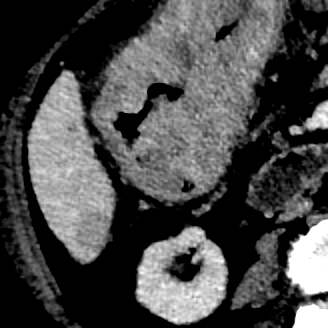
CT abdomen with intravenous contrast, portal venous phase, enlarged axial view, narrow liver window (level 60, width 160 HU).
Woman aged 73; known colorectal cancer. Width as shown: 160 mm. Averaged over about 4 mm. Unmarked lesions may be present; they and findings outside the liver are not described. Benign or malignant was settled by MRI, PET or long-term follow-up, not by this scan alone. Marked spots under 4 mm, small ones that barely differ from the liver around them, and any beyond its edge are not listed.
Findings: This slice shows a mildly hypoattenuating lesion of about 20 x 16 mm in the right lobe, subcapsular. Its attenuation is about 70 HU; the background liver is about 85 HU.
Impression: Mildly hypoattenuating lesion in the right lobe, up to 20 mm here.
Outcome: It was classed as benign on MRI, PET or follow-up.